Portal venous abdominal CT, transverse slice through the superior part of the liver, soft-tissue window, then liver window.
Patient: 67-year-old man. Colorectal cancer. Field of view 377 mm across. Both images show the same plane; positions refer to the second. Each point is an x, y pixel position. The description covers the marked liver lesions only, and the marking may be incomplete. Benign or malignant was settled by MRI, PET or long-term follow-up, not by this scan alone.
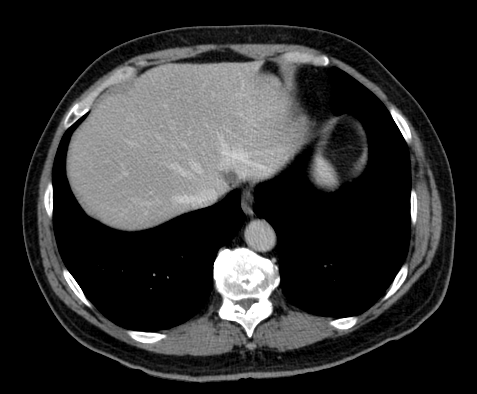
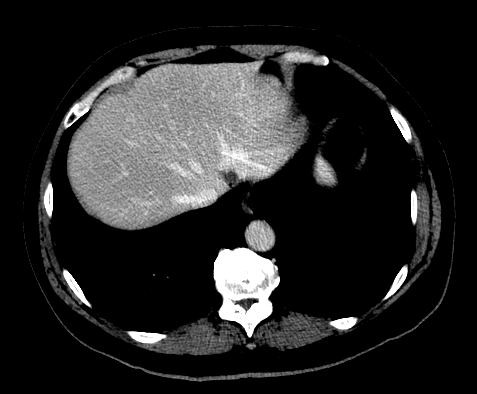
- Findings: This slice shows an oval hypoattenuating lesion of about 11 x 8 mm in the left lobe.
- Appearance: It measures about 35 HU relative to about 115 HU in the adjacent liver.
- Position: (230, 175).
- Impression: Oval hypoattenuating lesion in the left lobe, up to 11 mm here.
- Outcome: Benign lesion.